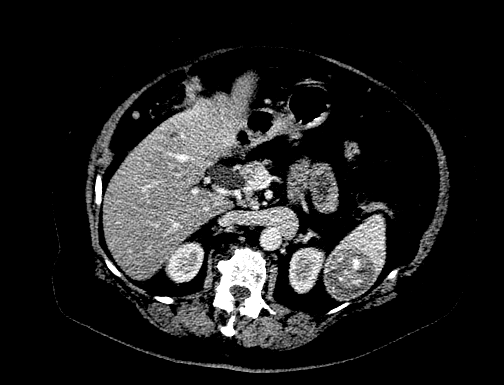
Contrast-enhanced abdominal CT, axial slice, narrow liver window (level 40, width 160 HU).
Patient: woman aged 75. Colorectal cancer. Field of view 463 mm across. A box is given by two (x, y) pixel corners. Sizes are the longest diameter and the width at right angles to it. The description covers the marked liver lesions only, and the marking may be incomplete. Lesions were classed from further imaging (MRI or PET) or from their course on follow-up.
Liver: There is an oval hypoattenuating lesion in the liver, measuring about 10 by 6 mm. Its attenuation is about 20 HU; the background liver is about 60 HU. Location on the image: (168, 131)-(179, 137).
Impression: Oval hypoattenuating lesion in the liver, up to 10 mm here.
Outcome: On further imaging or long-term follow-up, it proved benign.